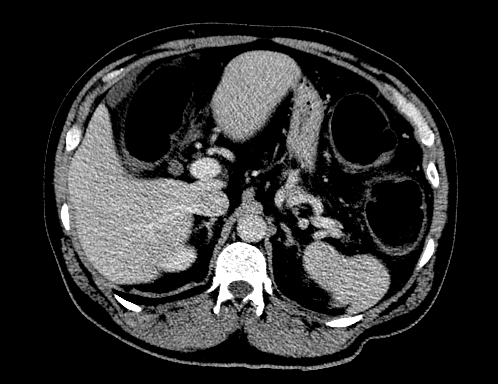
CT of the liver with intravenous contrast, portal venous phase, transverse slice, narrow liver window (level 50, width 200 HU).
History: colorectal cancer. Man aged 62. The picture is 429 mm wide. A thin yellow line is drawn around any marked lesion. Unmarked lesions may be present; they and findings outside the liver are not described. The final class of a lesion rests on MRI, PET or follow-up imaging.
- Findings: No focal lesion was marked in the liver shown.